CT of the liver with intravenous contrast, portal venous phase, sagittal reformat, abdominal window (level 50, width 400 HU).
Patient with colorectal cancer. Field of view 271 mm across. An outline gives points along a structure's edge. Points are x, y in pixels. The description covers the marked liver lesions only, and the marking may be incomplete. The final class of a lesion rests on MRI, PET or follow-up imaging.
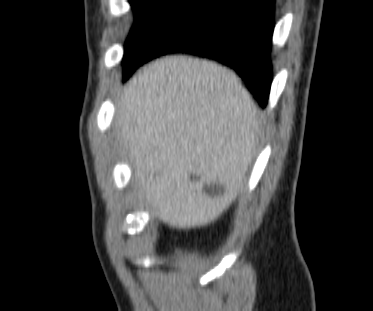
Findings: This plane shows two marked liver lesions. (1) 1.8 x 1.3 cm markedly hypoattenuating focal lesion in the right liver lobe, in its inferior part, outline 205,182 223,182 225,184 225,192 223,193 224,197 206,197 206,193 203,189. (2) 1.0 x 0.8 cm hypoattenuating focal lesion in the right liver lobe, inferiorly, outline 190,171 196,171 197,173 200,173 200,181 189,181 188,173. Lesion 1 measures about 20 HU relative to about 95 HU in the background liver.
Summary: Two liver lesions in the right lobe, the larger 1.8 cm on this plane.
Final class: Both were benign.